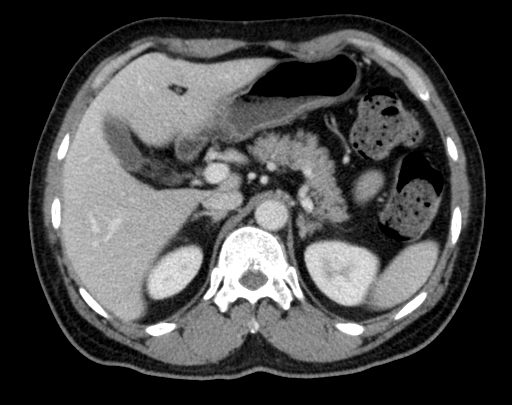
CT abdomen with intravenous contrast, portal venous phase, axial slice, abdominal window (level 50, width 350 HU).
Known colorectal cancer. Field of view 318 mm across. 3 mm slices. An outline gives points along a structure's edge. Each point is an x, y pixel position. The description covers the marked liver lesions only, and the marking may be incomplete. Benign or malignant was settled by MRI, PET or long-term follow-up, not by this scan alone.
- Findings: No liver lesion is outlined on this slice. Liver attenuation is about 115 HU.